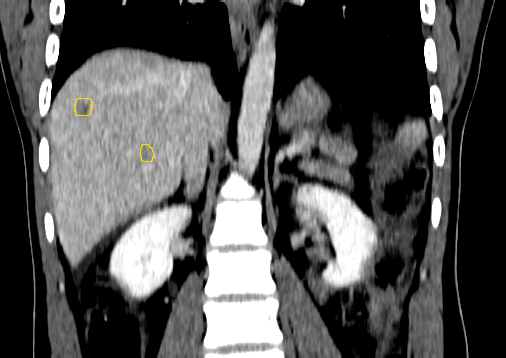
CT of the upper abdomen with intravenous contrast, portal venous phase, coronal reformat, liver window.
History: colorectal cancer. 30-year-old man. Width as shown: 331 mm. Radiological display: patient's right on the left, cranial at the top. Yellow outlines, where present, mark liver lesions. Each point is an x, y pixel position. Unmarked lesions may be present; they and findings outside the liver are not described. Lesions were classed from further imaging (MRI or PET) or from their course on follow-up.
Liver: Two focal liver lesions are marked on this plane. (1) 9 mm hypoattenuating focal lesion in the right hepatic lobe, at (83, 106). (2) 8 x 5 mm hypoattenuating lesion in the right hepatic lobe, with the plane passing through its anterior margin, at (146, 153).
IMPRESSION: Two liver lesions in the right lobe, the larger 9 mm on this plane.
Outcome: MRI, PET or follow-up imaging showed both to be benign.